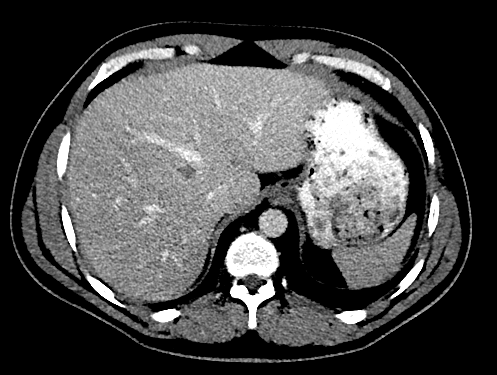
Abdominal CT, portal venous phase, three planes through one lesion, liver window.
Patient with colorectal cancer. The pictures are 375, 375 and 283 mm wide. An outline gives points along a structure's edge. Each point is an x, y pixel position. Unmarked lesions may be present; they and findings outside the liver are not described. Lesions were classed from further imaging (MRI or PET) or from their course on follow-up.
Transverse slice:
Oval hypoattenuating focal lesion in the liver, about 1.5 x 1.0 cm. Its attenuation is about 60 HU; the background liver is about 90 HU. Its edge follows 185,164 190,164 195,170 195,172 187,177 184,177 182,172 176,169 177,167 181,165 184,166.
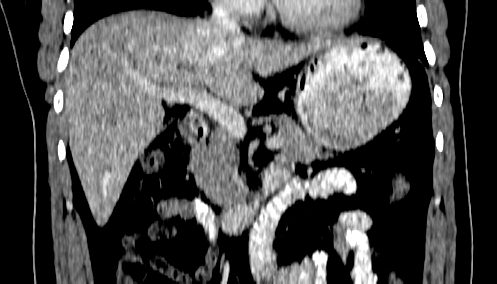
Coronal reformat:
1.5 x 0.9 cm. Its edge follows 178,61 189,61 189,63 194,66 194,71 192,73 181,71 180,68 176,67 178,66.
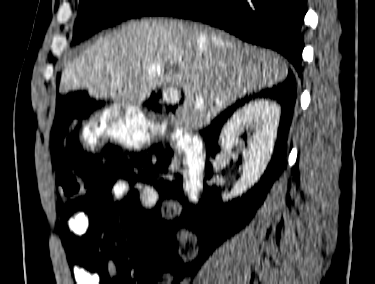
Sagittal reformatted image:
1.3 x 0.8 cm. Its edge follows 165,61 170,61 171,64 176,64 178,73 169,73 168,71 165,71.
Impression: Over all slices, the lesion is 1.5 x 1.2 x 1.0 cm in extent (transverse x anteroposterior x craniocaudal), about 0.67 mL.
Outcome: It was classed as benign on MRI, PET or follow-up.